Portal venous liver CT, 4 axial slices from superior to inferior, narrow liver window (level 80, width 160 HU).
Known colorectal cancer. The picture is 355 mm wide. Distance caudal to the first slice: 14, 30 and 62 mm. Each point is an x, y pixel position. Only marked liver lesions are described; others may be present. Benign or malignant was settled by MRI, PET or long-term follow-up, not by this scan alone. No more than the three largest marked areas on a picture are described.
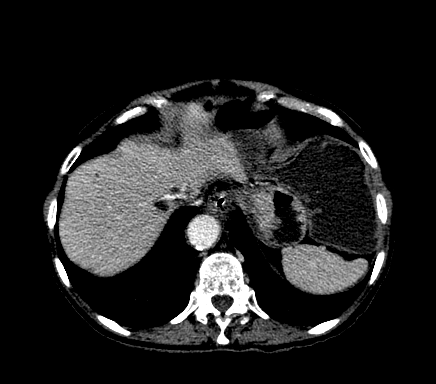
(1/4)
This slice shows two marked liver lesions. (1) 14 x 10 mm oval markedly hypoattenuating lesion in the liver, near the dome, at (161, 204). (2) 5 x 3 mm hypoattenuating lesion in the right lobe, near the hepatic dome, at (96, 175). Lesion 2 is too small to characterize. Lesion 1's attenuation is about 5 HU; the background liver is about 85 HU. It is well defined.
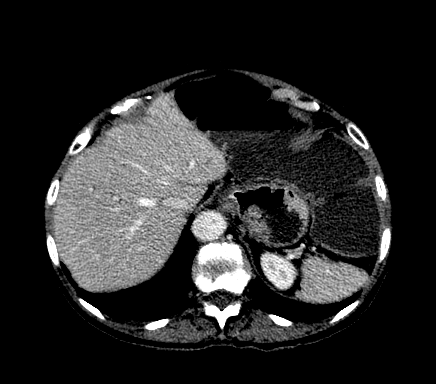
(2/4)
No liver lesion is outlined on this slice. The liver measures about 95 HU.
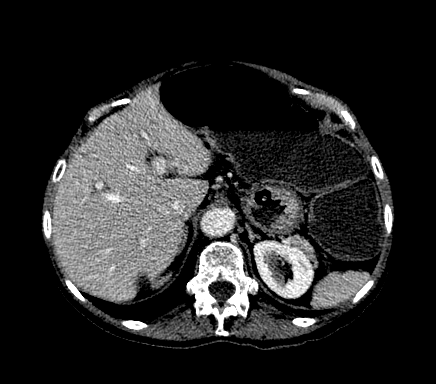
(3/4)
No liver lesion was outlined on this slice. Liver attenuation is about 95 HU.
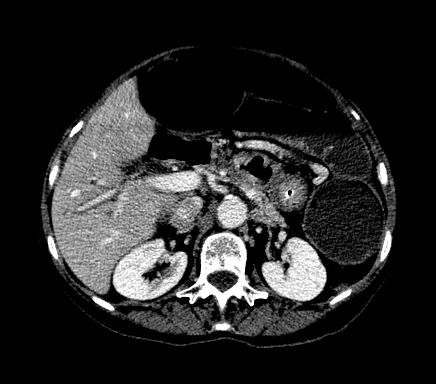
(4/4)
No focal lesion was marked in the liver shown. Liver attenuation is about 95 HU.
IMPRESSION: The scan shows two marked liver lesions. The larger has a longest axial diameter of 14 mm over all slices and a craniocaudal extent of 8 mm; its volume is about 0.62 mL.
Outcome: On further imaging or long-term follow-up, both proved benign.